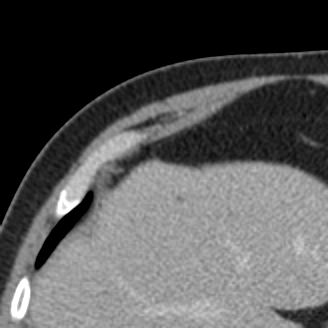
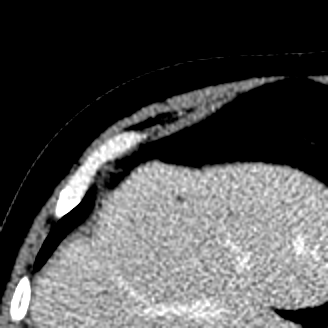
CT of the upper abdomen with intravenous contrast, portal venous phase, enlarged part of an axial slice, shown in an abdominal window and a narrow liver window.
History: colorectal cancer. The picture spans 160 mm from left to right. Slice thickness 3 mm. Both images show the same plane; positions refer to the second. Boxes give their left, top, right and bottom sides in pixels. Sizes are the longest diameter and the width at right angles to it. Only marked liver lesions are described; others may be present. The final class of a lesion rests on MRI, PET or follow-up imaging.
Findings: There is a hypoattenuating lesion in the liver, measuring about 6 mm. It is too small to characterize. Its bounding box is left=174, top=194, right=185, bottom=205.
IMPRESSION: Hypoattenuating lesion of 6 mm in the liver.
Outcome: MRI, PET or follow-up imaging showed it to be benign.